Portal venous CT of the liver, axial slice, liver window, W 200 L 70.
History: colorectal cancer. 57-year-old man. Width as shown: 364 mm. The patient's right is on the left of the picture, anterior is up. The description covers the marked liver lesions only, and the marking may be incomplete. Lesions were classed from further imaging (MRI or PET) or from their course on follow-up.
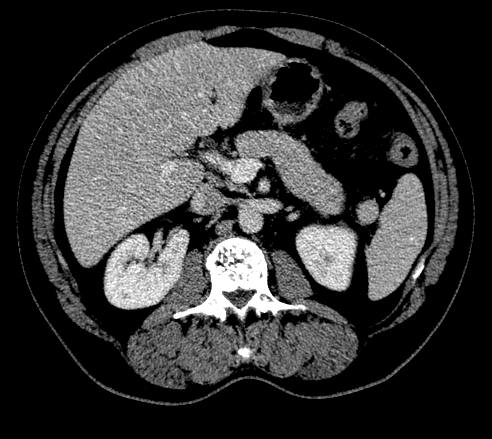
{"findings": "No liver lesion is outlined on this slice. Liver attenuation is about 90 HU."}